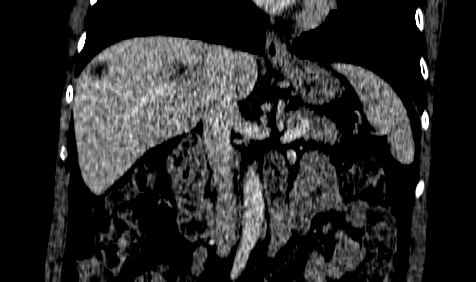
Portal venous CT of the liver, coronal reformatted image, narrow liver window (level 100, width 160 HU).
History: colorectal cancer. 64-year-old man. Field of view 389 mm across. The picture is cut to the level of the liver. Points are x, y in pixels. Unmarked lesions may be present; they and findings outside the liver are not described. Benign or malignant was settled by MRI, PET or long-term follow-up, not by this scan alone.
- Findings: Two marked liver lesions are seen on this plane. (1) 20 by 18 mm round hypoattenuating lesion in the liver, at (179, 70). (2) 15 by 13 mm rounded hypoattenuating lesion in the right lobe, about 45 HU, at (99, 68).
- Appearance: Lesion 1's attenuation is about 70 HU; the background liver is about 100 HU.
- Impression: Two liver lesions, the larger 20 mm on this plane.
- Outcome: Both were classed as benign on MRI, PET or follow-up.